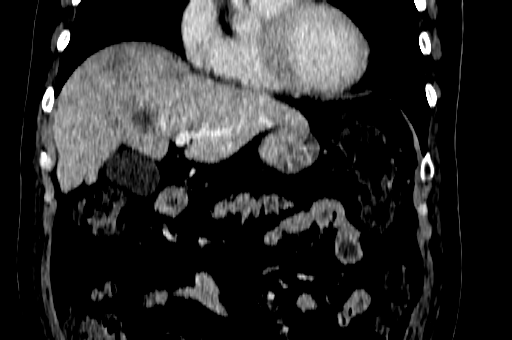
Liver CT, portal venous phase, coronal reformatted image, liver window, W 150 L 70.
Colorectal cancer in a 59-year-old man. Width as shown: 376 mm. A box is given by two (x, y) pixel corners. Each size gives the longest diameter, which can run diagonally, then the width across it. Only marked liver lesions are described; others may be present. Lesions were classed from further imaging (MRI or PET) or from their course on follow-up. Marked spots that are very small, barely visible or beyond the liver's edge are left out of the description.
{"findings": "At least three marked liver lesions are seen on this plane. (1) 2.1 x 1.9 cm round mildly hypoattenuating focal lesion in the right lobe, within (105, 46)-(131, 70). (2) 1.8 x 1.7 cm hypoattenuating lesion in the liver, about 35 HU, within (133, 109)-(158, 132). (3) 1.7 x 0.8 cm hypoattenuating lesion in the liver, about 55 HU, within (169, 65)-(183, 83).", "appearance": "Lesion 1's attenuation is about 55 HU; the adjacent liver is about 70 HU.", "impression": "Multiple liver lesions, up to 2.1 cm here. All are hypoattenuating to the liver.", "outcome": "All of them proved malignant."}